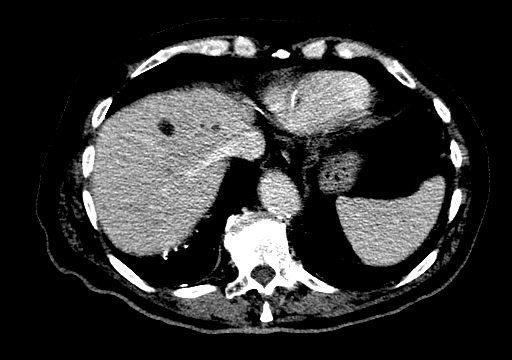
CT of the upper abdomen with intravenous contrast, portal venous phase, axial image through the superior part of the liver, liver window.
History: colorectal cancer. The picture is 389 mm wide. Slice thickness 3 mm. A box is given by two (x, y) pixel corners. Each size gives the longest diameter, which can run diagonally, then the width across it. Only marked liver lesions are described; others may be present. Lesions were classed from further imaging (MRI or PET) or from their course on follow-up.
FINDINGS: This slice shows three marked liver lesions. (1) 17 x 12 mm oval markedly hypoattenuating lesion in the right lobe, within (156, 117)-(175, 137). (2) 6 mm hypoattenuating lesion in the liver, within (213, 125)-(219, 131). (3) Hypoattenuating lesion, 5 mm, in the liver, within (199, 123)-(204, 128). Lesions 2 and 3 are too small to characterize. Lesion 1 has about 80 HU lower attenuation than the background liver (10 versus 90 HU). Its margin is well defined.
Conclusion: Multiple liver lesions, up to 17 mm here. All are hypoattenuating to the liver.
Result of further work-up: All of them were benign.